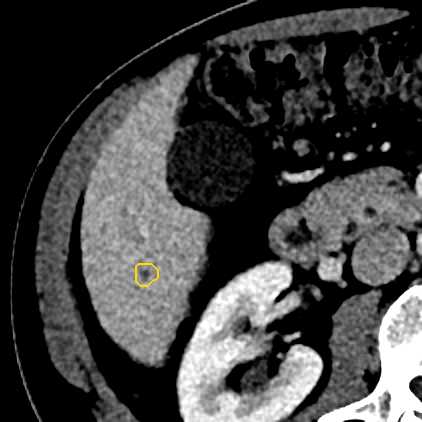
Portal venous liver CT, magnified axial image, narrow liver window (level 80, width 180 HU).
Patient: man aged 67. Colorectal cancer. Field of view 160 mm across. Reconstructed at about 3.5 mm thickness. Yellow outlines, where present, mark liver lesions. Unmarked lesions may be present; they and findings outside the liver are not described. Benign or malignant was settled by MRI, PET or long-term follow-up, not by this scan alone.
A hypoattenuating focal lesion is seen in the right liver lobe, in its inferior part; it measures about 0.6 cm on this slice. It is under 1 cm, too small to characterize on CT. MRI, PET or follow-up imaging showed it to be benign.